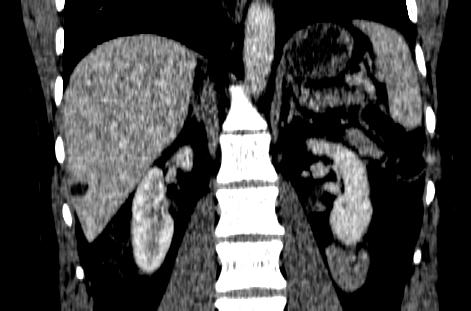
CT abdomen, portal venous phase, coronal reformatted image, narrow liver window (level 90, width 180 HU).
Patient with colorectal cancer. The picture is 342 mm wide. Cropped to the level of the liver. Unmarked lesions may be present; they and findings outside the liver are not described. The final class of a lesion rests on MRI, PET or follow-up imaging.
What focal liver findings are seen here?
This plane shows a markedly hypoattenuating lesion of about 15 x 13 mm in the right lobe, inferiorly.
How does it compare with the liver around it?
It measures about 10 HU relative to about 95 HU in the background liver. It is well defined.
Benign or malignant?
Benign.